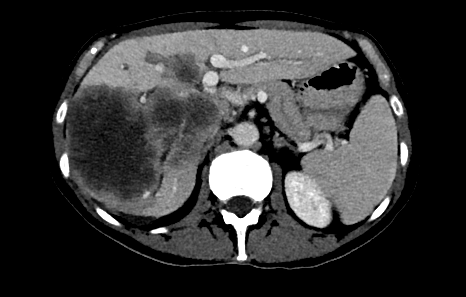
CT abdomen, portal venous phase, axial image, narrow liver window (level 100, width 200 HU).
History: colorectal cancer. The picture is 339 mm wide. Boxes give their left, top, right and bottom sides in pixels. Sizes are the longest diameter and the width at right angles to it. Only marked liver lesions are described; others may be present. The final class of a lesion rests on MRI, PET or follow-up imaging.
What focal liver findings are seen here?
Heterogeneous lesion mostly in the right hepatic lobe, about 123 x 92 mm.
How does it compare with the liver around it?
Most of it measures between 20 and 65 HU, relative to about 100 HU in the adjacent liver.
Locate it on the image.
Its bounding box is left=68, top=53, right=213, bottom=198.
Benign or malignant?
MRI, PET or follow-up imaging showed it to be malignant.